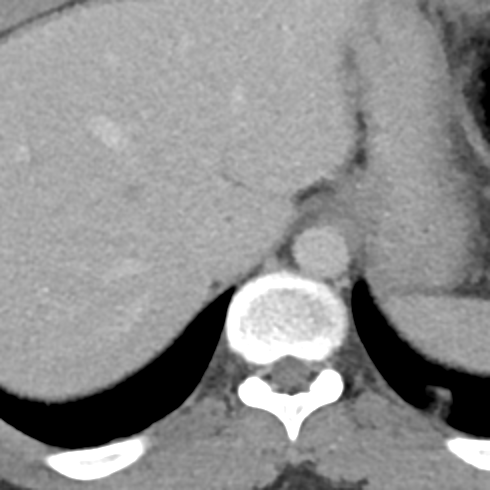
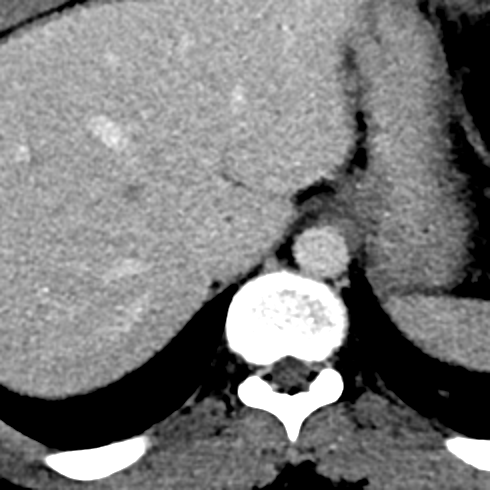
Portal venous CT of the liver, magnified axial image through the mid liver, soft-tissue window, then liver window.
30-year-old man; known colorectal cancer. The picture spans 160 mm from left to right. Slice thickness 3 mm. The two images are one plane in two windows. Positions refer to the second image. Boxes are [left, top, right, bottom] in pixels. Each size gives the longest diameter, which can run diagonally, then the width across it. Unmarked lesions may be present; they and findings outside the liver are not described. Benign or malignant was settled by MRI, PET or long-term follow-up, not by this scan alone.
Description: There is a hypoattenuating focal lesion in the right hepatic lobe, measuring about 7 mm. It is too small to characterize. Location on the image: [124, 182, 143, 201].
Impression: Hypoattenuating focal lesion in the right hepatic lobe, 7 mm on this slice.
Outcome: It was classed as benign on MRI, PET or follow-up.